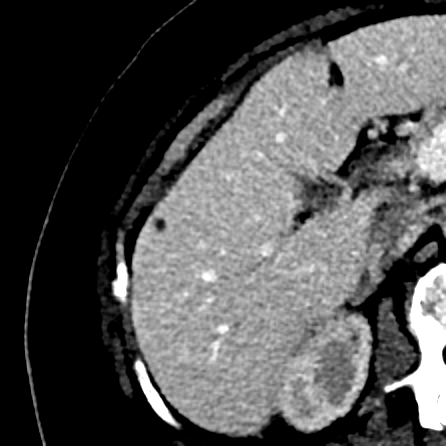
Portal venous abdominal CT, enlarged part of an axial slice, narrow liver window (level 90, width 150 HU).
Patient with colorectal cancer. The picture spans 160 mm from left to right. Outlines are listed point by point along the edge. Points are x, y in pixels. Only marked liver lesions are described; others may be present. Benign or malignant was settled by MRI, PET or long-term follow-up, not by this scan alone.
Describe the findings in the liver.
There is a hypoattenuating focal lesion in the right hepatic lobe, measuring about 0.6 cm.
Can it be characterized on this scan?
It is too small to characterize on this CT alone.
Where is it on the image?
Outline: (156, 218) (163, 218) (167, 222) (165, 233) (152, 231) (152, 220).
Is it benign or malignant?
On further imaging or long-term follow-up, it proved benign.